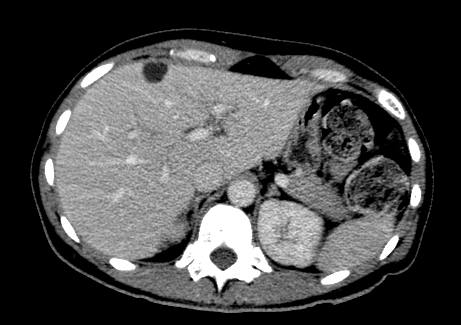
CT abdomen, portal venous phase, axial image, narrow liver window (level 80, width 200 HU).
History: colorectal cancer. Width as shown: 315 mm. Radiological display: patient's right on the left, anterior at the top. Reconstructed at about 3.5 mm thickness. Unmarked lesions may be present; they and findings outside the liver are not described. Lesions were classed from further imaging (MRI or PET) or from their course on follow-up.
{"findings": "There is a round hypoattenuating lesion in the liver, measuring about 20 by 17 mm.", "appearance": "It measures about 15 HU relative to about 105 HU in the background liver. It is well defined.", "impression": "Round hypoattenuating lesion of 20 mm in the liver.", "outcome": "It proved benign."}